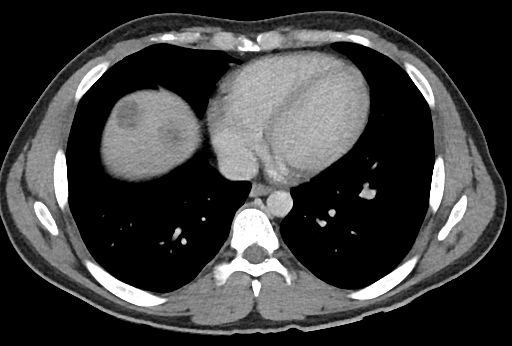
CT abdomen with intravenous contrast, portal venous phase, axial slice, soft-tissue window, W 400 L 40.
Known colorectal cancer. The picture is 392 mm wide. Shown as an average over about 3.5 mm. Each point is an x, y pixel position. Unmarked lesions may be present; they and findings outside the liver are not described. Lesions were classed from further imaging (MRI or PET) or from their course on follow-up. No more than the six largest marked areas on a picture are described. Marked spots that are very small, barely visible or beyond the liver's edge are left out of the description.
Liver: This slice shows at least three marked liver lesions. (1) 2.3 x 2.2 cm rounded hypoattenuating focal lesion in the right hepatic lobe, anteriorly, subcapsular, at (129, 114). (2) Oval heterogeneous focal lesion, 2.2 x 1.7 cm, mostly 30 to 55 HU, in the liver, at (170, 134). (3) Oval hypoattenuating lesion, 1.1 x 0.8 cm, about 30 HU, in the right hepatic lobe, subcapsular, with the slice passing through its superior margin, at (103, 150). Lesion 1's attenuation is about 30 HU; the background liver is about 80 HU.
IMPRESSION: Multiple liver lesions, up to 2.3 cm here.
Outcome: All of them were malignant.